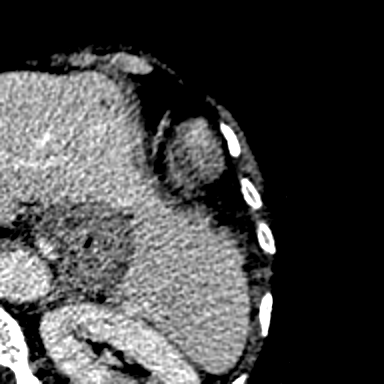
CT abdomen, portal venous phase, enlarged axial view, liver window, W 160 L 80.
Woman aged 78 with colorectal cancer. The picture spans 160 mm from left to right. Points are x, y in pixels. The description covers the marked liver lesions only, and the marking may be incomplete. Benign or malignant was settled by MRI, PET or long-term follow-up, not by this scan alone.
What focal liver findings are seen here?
There is a hypoattenuating lesion in the left hepatic lobe, measuring about 8 by 5 mm.
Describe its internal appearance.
It is too small to characterize on this CT alone.
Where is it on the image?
Position: (106, 105).
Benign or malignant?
MRI, PET or follow-up imaging showed it to be benign.